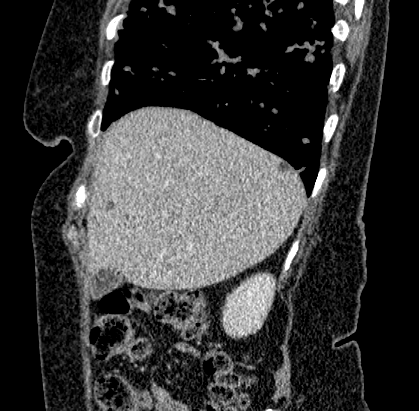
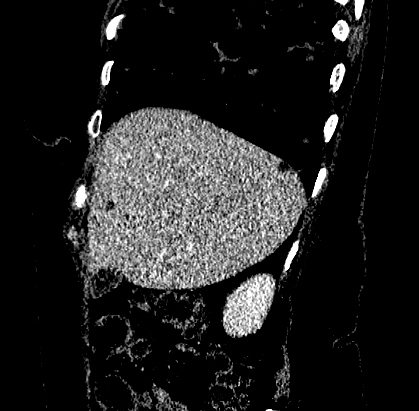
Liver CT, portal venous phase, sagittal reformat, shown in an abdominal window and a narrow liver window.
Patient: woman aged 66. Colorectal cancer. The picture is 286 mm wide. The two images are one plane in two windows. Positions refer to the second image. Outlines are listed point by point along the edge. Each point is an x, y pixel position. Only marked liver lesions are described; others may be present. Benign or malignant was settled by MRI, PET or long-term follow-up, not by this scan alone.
FINDINGS: Two focal liver lesions are marked on this plane. (1) 10 x 7 mm hypoattenuating lesion in the right hepatic lobe, posteriorly, subcapsular, outline 279,164 287,164 289,167 287,168 289,170 288,172 278,172 276,167. (2) 8 x 6 mm hypoattenuating lesion in the right hepatic lobe, anteriorly, outline 106,202 115,203 116,205 114,210 108,210 104,207. Lesion 2 is under 1 cm, too small to characterize on CT.
Summary: Two liver lesions in the right lobe, the larger 10 mm on this plane.
Outcome: On further imaging or long-term follow-up, both proved benign.